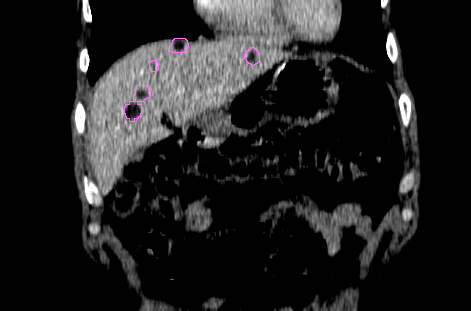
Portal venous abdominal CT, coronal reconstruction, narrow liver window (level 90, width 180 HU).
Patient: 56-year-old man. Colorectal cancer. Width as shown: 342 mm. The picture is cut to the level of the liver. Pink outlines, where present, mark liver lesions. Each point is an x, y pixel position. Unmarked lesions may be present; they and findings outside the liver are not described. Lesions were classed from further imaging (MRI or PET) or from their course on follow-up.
Liver: Five focal liver lesions are marked on this plane. (1) Markedly hypoattenuating focal lesion, 13 by 12 mm, in the right hepatic lobe, at (132, 111). (2) 10 by 7 mm markedly hypoattenuating lesion in the liver, subcapsular, about 10 HU, at (179, 45). (3) Hypoattenuating focal lesion, 10 by 7 mm, in the liver, at (142, 92). (4) Hypoattenuating focal lesion, 9 by 7 mm, in the left lobe, at (252, 56). (5) 5 by 3 mm hypoattenuating lesion in the liver, at (153, 64). Lesions 4 and 5 are too small to characterize on this CT alone. Lesion 1 has about 85 HU lower attenuation than the background liver (15 versus 100 HU). It is well defined.
Conclusion: Multiple liver lesions in both lobes, up to 13 mm here. All are hypoattenuating to the liver.
Final classification: All of them proved benign.